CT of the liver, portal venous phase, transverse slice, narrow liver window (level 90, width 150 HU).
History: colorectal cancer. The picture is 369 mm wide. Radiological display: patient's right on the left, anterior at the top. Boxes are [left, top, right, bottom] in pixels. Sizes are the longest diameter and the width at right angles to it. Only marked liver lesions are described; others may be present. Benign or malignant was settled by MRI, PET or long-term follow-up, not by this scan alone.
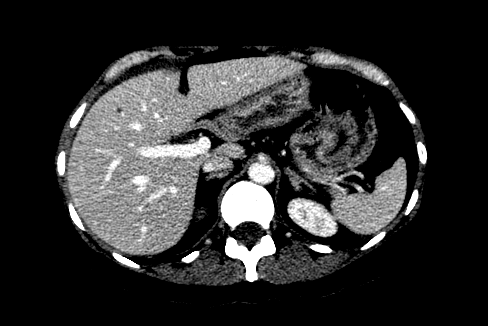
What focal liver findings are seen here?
This slice shows a hypoattenuating lesion of about 4 mm in the right liver lobe, anteriorly.
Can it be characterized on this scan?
It is under 1 cm, too small to characterize on CT.
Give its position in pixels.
Location on the image: [117, 108, 121, 112].
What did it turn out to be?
On further imaging or long-term follow-up, it proved benign.